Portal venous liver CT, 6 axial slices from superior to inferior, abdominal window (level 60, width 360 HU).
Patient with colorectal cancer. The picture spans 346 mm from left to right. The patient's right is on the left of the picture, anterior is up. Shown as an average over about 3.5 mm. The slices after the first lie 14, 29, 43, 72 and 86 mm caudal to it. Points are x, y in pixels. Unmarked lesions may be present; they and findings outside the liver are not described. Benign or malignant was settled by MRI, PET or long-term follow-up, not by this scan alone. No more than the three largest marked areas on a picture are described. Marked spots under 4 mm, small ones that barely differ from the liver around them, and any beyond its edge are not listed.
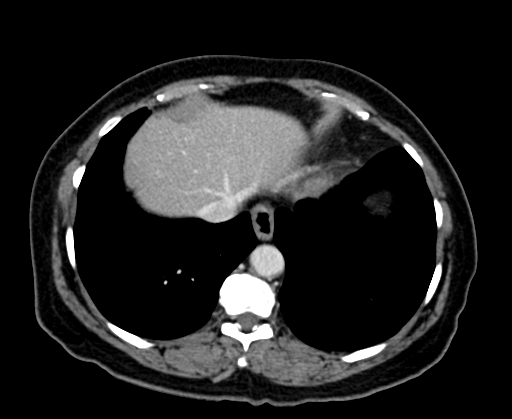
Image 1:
No focal lesion was marked in the liver shown.
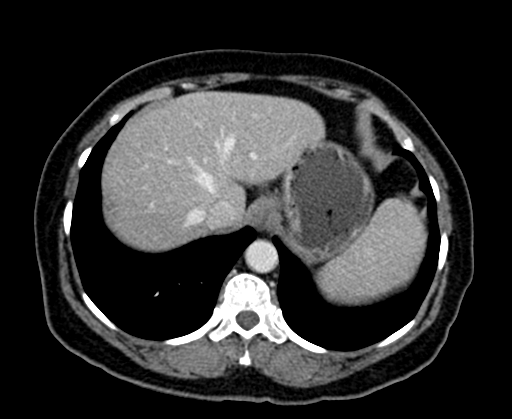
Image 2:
No focal liver lesion is marked on this slice.
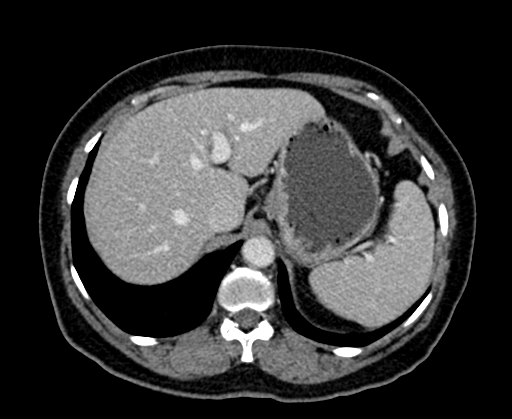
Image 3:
No liver lesion is outlined on this slice.
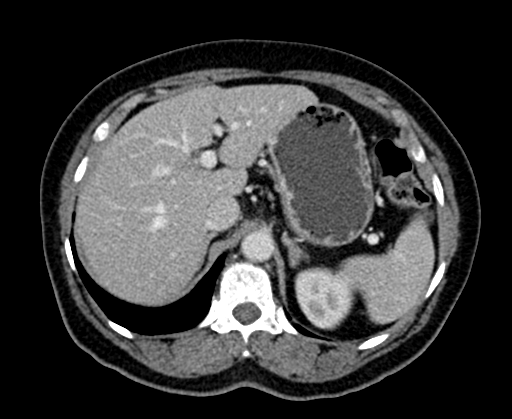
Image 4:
No focal liver lesion is marked on this slice.
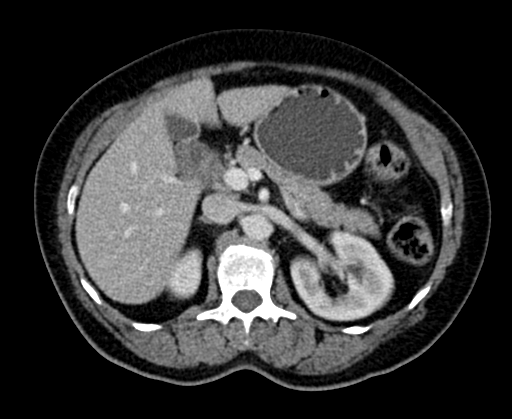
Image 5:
No liver lesion was outlined on this slice.
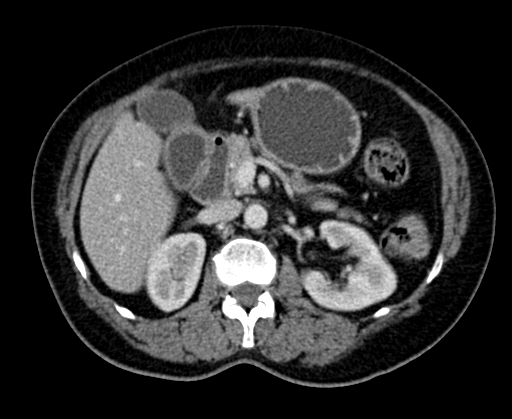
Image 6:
No focal liver lesion is marked on this slice.
IMPRESSION: No liver lesion was marked on any slice.